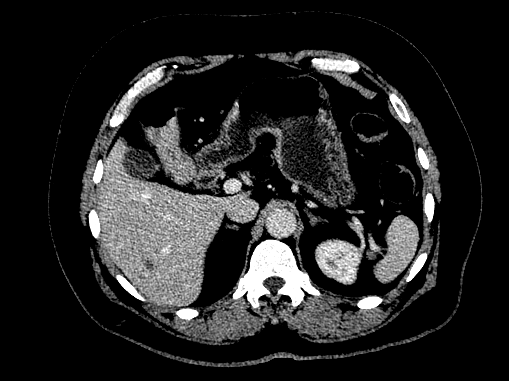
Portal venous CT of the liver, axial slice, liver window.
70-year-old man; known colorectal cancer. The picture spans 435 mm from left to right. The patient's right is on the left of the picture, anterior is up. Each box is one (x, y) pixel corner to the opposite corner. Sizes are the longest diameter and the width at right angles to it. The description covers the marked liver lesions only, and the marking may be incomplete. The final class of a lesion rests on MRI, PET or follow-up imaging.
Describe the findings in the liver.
This slice shows a hypoattenuating lesion of about 5 x 2 mm in the right hepatic lobe, posteriorly. This slice passes through the inferior margin of the lesion.
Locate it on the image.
Position: (148, 264) to (153, 266).
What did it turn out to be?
It was classed as benign on MRI, PET or follow-up.